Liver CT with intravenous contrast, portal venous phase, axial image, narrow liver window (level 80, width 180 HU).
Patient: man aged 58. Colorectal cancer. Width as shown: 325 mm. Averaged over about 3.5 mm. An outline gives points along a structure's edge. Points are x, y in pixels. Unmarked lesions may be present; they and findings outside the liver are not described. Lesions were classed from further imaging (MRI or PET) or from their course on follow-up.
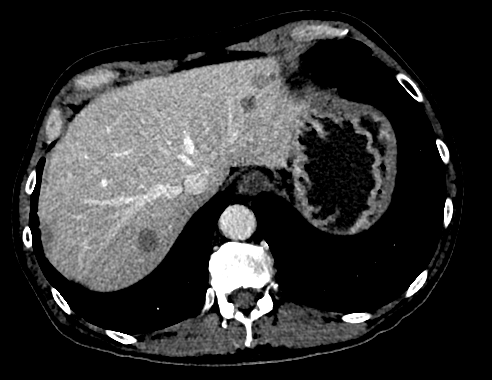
Three focal liver lesions are marked on this slice. (1) 21 x 15 mm oval hypoattenuating focal lesion in the right liver lobe, outline 140,224 150,227 157,233 158,242 155,252 144,252 138,248 136,244 136,230. (2) Ovoid hypoattenuating focal lesion, 19 x 14 mm, in the left liver lobe, outline 257,67 265,71 271,70 275,73 274,81 262,89 251,87 248,84 248,78. (3) Round hypoattenuating focal lesion, 16 x 14 mm, in the left lobe, outline 244,94 257,96 260,100 259,106 247,116 241,114 237,108 239,98. Lesion 1 has about 30 HU lower attenuation than the adjacent liver (55 versus 85 HU). On further imaging or long-term follow-up, all of them proved malignant.